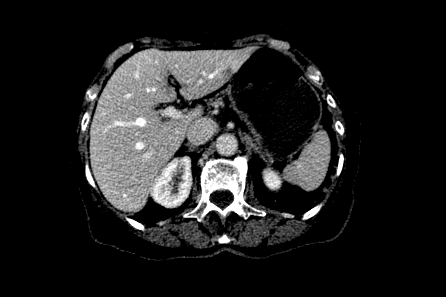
Portal venous abdominal CT, axial, coronal and sagittal views through a lesion, liver window, W 180 L 100.
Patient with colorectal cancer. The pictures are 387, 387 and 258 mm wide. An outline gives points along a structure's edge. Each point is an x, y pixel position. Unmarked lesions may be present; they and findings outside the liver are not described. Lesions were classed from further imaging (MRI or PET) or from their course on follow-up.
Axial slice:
This slice shows an ovoid hypoattenuating focal lesion of about 1.2 x 0.8 cm in the left hepatic lobe. It has about 35 HU lower attenuation than the background liver (85 versus 120 HU). Outline: (228, 67) (231, 68) (232, 72) (226, 77) (222, 77) (221, 76) (222, 70).
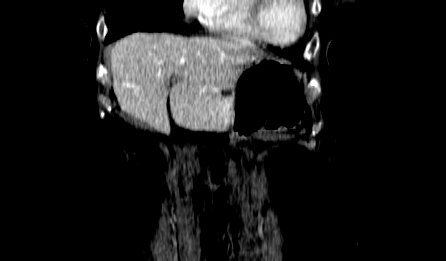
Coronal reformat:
1.1 x 0.8 cm. Its outline runs through (221, 88) (231, 88) (231, 94) (228, 94) (227, 96) (221, 96) (220, 93).
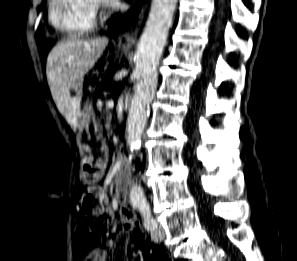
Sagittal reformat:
0.9 x 0.7 cm. Outline: (69, 88) (76, 88) (75, 90) (76, 96) (70, 96).
IMPRESSION: Across all its slices, the lesion extends 1.1 cm transverse, 1.0 cm anteroposterior and 0.8 cm craniocaudal, with a volume of about 0.44 mL.
Final class: Benign.